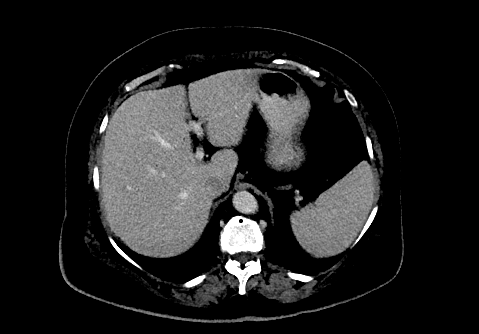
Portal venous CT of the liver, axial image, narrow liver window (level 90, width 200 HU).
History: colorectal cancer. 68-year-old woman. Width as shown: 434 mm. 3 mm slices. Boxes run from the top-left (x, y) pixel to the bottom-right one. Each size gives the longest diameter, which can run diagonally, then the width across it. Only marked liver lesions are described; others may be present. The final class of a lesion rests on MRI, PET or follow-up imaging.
Liver: No liver lesion was outlined on this slice. Liver attenuation is about 100 HU.